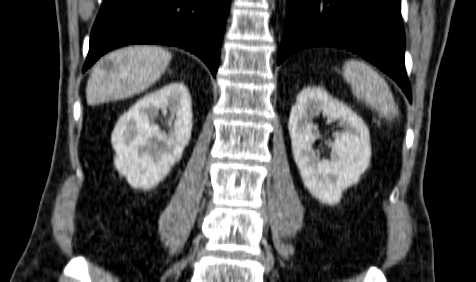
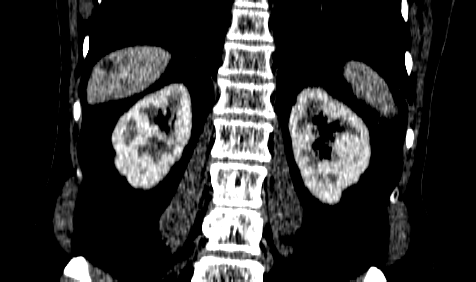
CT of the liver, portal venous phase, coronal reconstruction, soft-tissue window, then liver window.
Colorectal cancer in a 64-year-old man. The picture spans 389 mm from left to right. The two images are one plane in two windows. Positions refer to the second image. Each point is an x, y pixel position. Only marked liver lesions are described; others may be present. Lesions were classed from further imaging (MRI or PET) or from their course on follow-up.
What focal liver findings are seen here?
This plane shows two marked liver lesions.
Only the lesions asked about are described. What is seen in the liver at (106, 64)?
Rounded hypoattenuating lesion in the right liver lobe, subcapsular, about 13 by 12 mm. Its attenuation is about 40 HU; the background liver is about 100 HU. On further imaging or long-term follow-up, it proved benign.
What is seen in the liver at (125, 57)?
Hypoattenuating lesion in the right liver lobe, about 8 mm. It is too small to characterize. It proved to be benign.